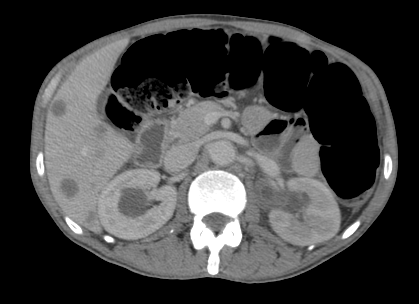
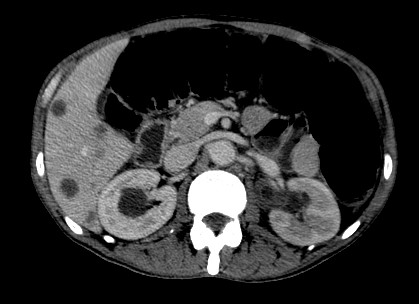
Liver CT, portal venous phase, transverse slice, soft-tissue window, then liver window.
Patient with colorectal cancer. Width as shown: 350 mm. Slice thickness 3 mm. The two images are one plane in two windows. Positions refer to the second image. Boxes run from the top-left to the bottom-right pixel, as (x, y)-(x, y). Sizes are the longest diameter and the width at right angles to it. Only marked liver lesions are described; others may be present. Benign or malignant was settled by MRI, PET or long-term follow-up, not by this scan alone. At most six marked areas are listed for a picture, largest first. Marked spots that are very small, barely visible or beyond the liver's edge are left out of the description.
Liver: This slice shows at least four marked liver lesions. (1) Rounded hypoattenuating lesion, 1.8 x 1.5 cm, in the right liver lobe, within (60, 178)-(78, 198). (2) 1.4 x 1.3 cm rounded hypoattenuating lesion in the right hepatic lobe, about 30 HU, within (50, 101)-(65, 116). (3) Rounded hypoattenuating lesion, 1.4 x 1.2 cm, about 55 HU, in the right lobe, within (94, 125)-(108, 140). (4) Round hypoattenuating lesion, 1.2 x 1.0 cm, about 50 HU, in the right lobe, within (85, 211)-(96, 223). Lesion 1 has about 60 HU lower attenuation than the background liver (30 versus 90 HU).
Conclusion: Multiple liver lesions in the right lobe, up to 1.8 cm here. All are hypoattenuating to the liver.
Outcome: On further imaging or long-term follow-up, all of them proved malignant.